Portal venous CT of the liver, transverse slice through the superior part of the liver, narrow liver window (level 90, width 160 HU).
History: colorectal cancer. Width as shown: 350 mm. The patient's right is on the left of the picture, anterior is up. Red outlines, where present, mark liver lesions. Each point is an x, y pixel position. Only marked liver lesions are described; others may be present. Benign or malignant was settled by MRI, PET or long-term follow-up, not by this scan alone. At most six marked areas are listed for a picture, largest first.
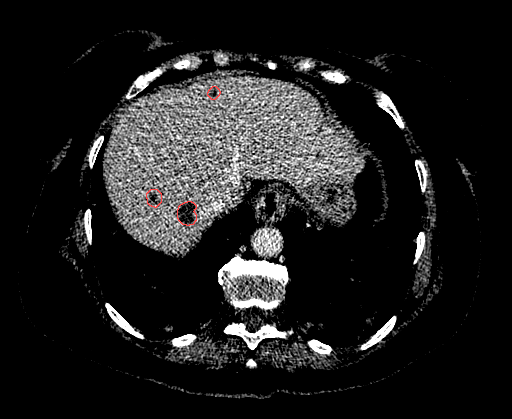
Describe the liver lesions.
This slice shows three marked liver lesions. (1) Markedly hypoattenuating lesion, 1.6 x 1.2 cm, in the right lobe, at (186, 215). (2) Hypoattenuating lesion, 0.9 x 0.7 cm, in the right lobe, at (154, 196). (3) Hypoattenuating lesion, 0.6 cm, in the liver, at (214, 92). Lesions 2 and 3 are too small to characterize.
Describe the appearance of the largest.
Lesion 1 has about 80 HU lower attenuation than the background liver (15 versus 95 HU). Its margin is well defined.
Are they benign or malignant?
All of them proved benign.